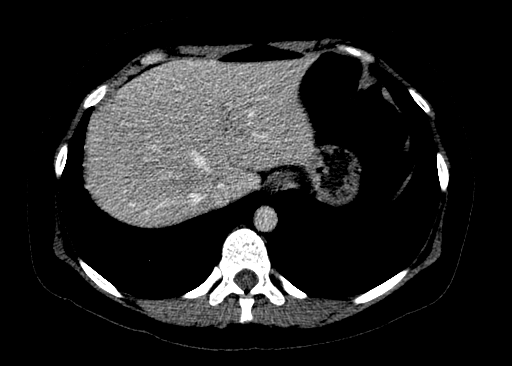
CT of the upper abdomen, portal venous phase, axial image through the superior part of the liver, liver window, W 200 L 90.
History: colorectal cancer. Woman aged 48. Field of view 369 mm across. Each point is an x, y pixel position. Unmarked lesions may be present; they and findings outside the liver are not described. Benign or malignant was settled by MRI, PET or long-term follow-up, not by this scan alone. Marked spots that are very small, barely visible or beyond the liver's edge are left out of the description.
Description: No liver lesion is outlined on this slice. Liver attenuation is about 100 HU.